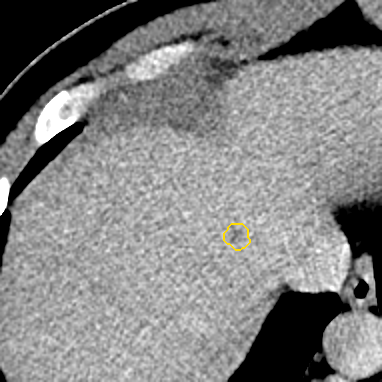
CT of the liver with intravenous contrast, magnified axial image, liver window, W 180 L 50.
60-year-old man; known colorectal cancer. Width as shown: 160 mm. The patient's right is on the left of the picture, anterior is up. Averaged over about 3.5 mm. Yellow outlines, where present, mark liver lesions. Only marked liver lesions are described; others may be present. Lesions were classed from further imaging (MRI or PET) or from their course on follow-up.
There is a hypoattenuating lesion in the liver, measuring about 0.8 cm. It is under 1 cm, too small to characterize on CT. On further imaging or long-term follow-up, it proved benign.